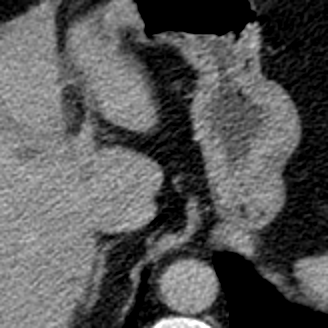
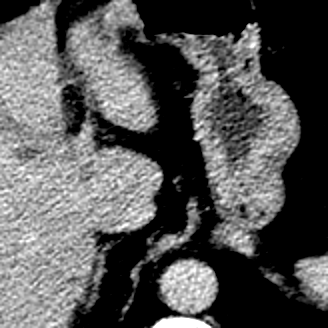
CT of the liver, magnified axial image, shown in an abdominal window and a narrow liver window.
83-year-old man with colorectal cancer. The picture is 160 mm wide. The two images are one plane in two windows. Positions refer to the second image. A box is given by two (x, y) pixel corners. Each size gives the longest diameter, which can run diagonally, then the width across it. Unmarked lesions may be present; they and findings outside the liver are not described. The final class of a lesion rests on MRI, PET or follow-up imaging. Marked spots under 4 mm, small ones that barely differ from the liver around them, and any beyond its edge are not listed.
- Findings: This slice shows a hypoattenuating focal lesion of about 9 mm in the liver.
- Appearance: It is too small to characterize.
- Position: (80, 164)-(95, 181).
- Impression: Hypoattenuating focal lesion in the liver, up to 9 mm here.
- Outcome: MRI, PET or follow-up imaging showed it to be benign.